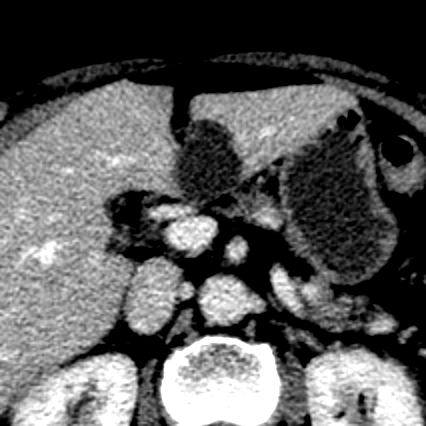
CT of the upper abdomen with intravenous contrast, portal venous phase, magnified axial image, liver window, W 180 L 80.
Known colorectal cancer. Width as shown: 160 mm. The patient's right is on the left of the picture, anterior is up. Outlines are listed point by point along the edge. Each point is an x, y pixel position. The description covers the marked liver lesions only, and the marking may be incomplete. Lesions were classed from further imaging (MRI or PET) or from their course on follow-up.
Description: This slice shows a markedly hypoattenuating lesion of about 31 by 27 mm mainly in the left lobe. It measures about 10 HU relative to about 100 HU in the background liver. Its margin is well defined. Its edge follows 200,122 215,122 231,132 233,147 241,160 241,173 237,183 229,189 208,195 207,199 188,199 187,195 178,191 170,176 174,169 174,152 186,141 190,128.
Summary: Markedly hypoattenuating lesion mainly in the left lobe, 31 mm on this slice.
Final classification: It proved benign.